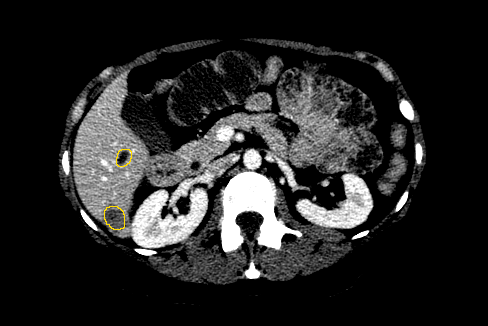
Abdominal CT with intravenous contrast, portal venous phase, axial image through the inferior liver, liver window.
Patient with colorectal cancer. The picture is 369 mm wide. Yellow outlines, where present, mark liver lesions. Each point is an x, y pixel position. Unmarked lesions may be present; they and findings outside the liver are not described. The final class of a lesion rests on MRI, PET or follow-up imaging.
FINDINGS: This slice shows two marked liver lesions. (1) 18 x 14 mm ovoid hypoattenuating lesion in the right hepatic lobe, in its inferior part, posteriorly, at (114, 216). (2) 12 x 8 mm oval hypoattenuating lesion in the right liver lobe, inferiorly, at (124, 156). Lesion 1 has about 40 HU lower attenuation than the background liver (60 versus 100 HU).
Summary: Two liver lesions in the right lobe, the larger 18 mm on this slice.
Outcome: Lesion 1 was malignant; lesion 2 was benign.